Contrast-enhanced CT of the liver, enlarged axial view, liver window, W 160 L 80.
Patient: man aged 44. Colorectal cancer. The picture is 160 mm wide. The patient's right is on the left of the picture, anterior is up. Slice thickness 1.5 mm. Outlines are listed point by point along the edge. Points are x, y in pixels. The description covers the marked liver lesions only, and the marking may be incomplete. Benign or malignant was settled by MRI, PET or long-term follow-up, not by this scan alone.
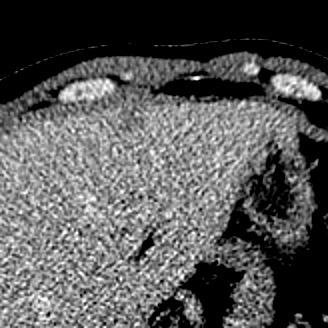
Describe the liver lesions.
Mildly hypoattenuating focal lesion in the left liver lobe, about 14 x 12 mm.
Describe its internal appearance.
Its attenuation is about 75 HU; the background liver is about 90 HU.
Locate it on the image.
Outline: 124,108 137,108 140,112 143,112 145,121 137,131 118,129 118,114.
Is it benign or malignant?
Malignant lesion.